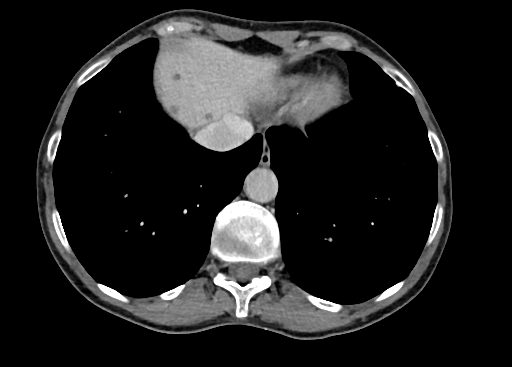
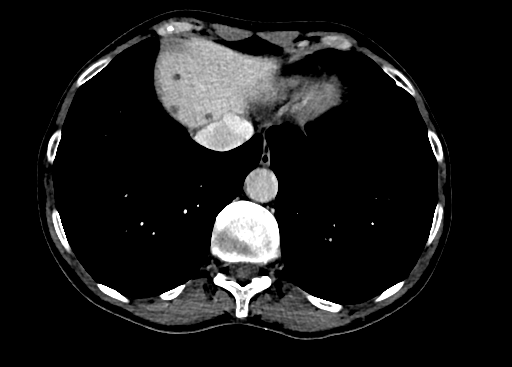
CT of the liver with intravenous contrast, portal venous phase, transverse slice, soft-tissue window, then liver window.
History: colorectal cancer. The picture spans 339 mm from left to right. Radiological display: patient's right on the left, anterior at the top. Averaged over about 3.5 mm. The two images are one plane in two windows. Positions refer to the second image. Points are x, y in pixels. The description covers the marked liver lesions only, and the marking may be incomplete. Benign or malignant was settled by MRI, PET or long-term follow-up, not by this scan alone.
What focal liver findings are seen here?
Three focal liver lesions are marked on this slice.
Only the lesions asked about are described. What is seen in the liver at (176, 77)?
Hypoattenuating lesion in the liver, near the hepatic dome, about 6 mm. It is under 1 cm, too small to characterize on CT. It was classed as benign on MRI, PET or follow-up.
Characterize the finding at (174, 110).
Hypoattenuating lesion in the liver, near the hepatic dome, subcapsular, about 9 mm. This slice passes through the superior margin of the lesion. It proved to be benign.
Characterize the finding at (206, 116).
Hypoattenuating focal lesion in the liver, near the hepatic dome, about 7 mm. It is under 1 cm, too small to characterize on CT. It proved benign.